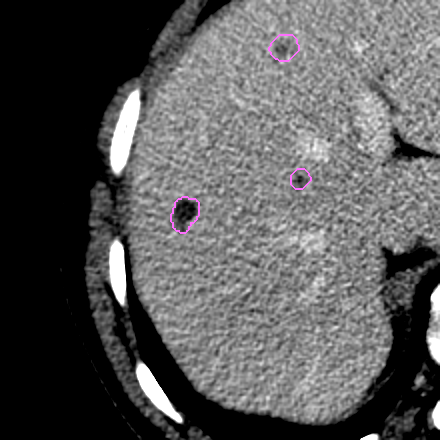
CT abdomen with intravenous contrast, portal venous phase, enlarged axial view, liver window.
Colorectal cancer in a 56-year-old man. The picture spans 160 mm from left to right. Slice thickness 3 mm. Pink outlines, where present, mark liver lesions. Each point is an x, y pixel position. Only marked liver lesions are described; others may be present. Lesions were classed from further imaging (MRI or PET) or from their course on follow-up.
Three focal liver lesions are marked on this slice. (1) 1.3 x 0.9 cm ovoid markedly hypoattenuating focal lesion in the right hepatic lobe, at (186, 210). (2) Hypoattenuating focal lesion, 0.7 cm, in the liver, at (285, 47). (3) Hypoattenuating lesion, 0.4 cm, in the right hepatic lobe, at (300, 178). Lesions 2 and 3 are too small to characterize on this CT alone. Lesion 1's attenuation is about 20 HU; the background liver is about 95 HU. It is well circumscribed. All of them proved to be benign.